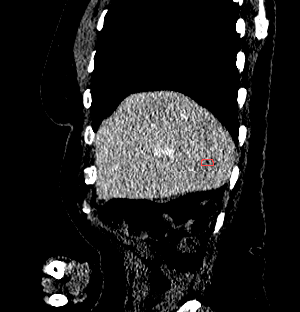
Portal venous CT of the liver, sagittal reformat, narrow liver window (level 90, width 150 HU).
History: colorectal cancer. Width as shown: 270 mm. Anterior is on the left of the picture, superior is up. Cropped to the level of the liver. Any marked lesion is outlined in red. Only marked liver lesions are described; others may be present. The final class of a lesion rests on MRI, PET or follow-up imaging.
Liver: Hypoattenuating lesion in the right liver lobe, about 8 by 3 mm.
Conclusion: Hypoattenuating lesion in the right liver lobe, up to 8 mm here.
Final class: It proved benign.